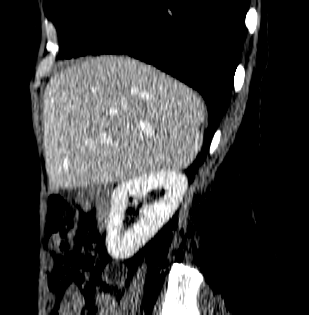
Portal venous liver CT, sagittal reformatted image, liver window.
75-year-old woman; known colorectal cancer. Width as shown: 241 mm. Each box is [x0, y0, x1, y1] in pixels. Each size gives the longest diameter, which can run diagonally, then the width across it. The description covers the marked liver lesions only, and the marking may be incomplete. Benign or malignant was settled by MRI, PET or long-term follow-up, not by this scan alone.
- Findings: There is a hypoattenuating lesion in the right liver lobe, posteriorly, subcapsular, measuring about 7 mm.
- Appearance: It is under 1 cm, too small to characterize on CT.
- Position: [198, 123, 205, 130].
- Impression: Hypoattenuating lesion in the right liver lobe, up to 7 mm here.
- Outcome: On further imaging or long-term follow-up, it proved benign.